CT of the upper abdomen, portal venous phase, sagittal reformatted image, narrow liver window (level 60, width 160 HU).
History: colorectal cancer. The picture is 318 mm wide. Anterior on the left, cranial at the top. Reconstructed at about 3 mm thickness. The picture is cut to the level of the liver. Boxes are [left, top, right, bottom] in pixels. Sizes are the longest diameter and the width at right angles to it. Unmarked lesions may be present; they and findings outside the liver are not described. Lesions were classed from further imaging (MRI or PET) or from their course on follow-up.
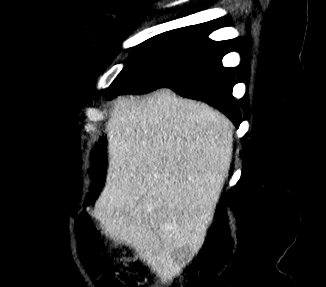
FINDINGS: A hypoattenuating lesion is seen in the right hepatic lobe; it measures about 22 x 17 mm on this plane. It measures about 70 HU relative to about 90 HU in the background liver. Location on the image: [172, 244, 191, 264].
Summary: Hypoattenuating lesion in the right hepatic lobe, 22 mm on this plane.
Outcome: MRI, PET or follow-up imaging showed it to be benign.